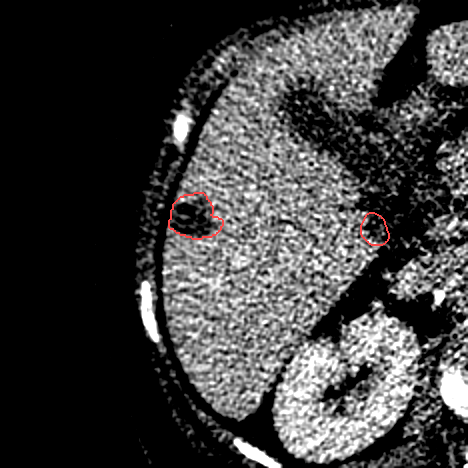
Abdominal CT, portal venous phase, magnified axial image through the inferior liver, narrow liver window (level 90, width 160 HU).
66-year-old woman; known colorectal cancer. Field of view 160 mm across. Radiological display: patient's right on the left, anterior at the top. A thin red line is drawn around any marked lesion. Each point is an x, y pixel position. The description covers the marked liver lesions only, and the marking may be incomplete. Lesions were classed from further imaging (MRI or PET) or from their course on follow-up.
Liver: This slice shows two marked liver lesions. (1) Hypoattenuating focal lesion, 1.7 x 1.5 cm, in the right lobe, inferiorly, subcapsular, at (191, 215). (2) 0.8 x 0.5 cm hypoattenuating lesion in the liver, subcapsular, with the slice passing through its inferior margin, at (373, 229). Lesion 1's attenuation is about 15 HU; the background liver is about 100 HU.
Impression: Two liver lesions, the larger 1.7 cm on this slice.
Result of further work-up: Both proved benign.